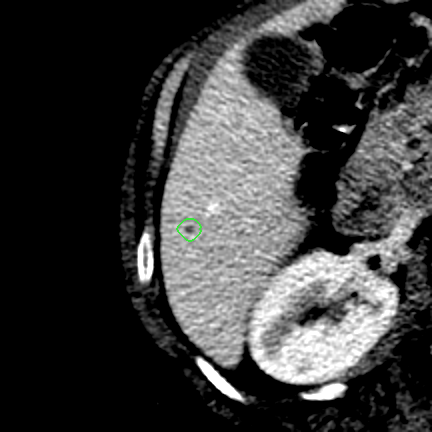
Portal venous liver CT, magnified axial image, liver window.
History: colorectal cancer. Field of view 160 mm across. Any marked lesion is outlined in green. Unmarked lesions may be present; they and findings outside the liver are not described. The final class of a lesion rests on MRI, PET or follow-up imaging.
Description: There is a hypoattenuating focal lesion in the right hepatic lobe, measuring about 5 mm. It is too small to characterize on this CT alone.
Summary: Hypoattenuating focal lesion in the right hepatic lobe, up to 5 mm here.
Outcome: On further imaging or long-term follow-up, it proved benign.